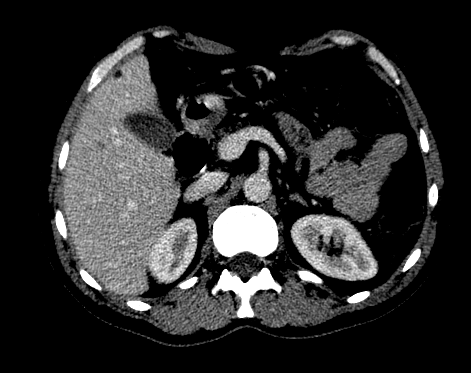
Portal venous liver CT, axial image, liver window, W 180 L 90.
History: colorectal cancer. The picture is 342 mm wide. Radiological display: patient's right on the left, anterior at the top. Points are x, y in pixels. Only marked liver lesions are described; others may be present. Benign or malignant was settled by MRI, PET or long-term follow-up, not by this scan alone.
{"findings": "A hypoattenuating focal lesion is seen in the right lobe, anteriorly; it measures about 8 mm on this slice.", "appearance": "It is too small to characterize.", "position": "(117, 74).", "impression": "Hypoattenuating focal lesion in the right lobe, 8 mm on this slice.", "outcome": "It was classed as benign on MRI, PET or follow-up."}